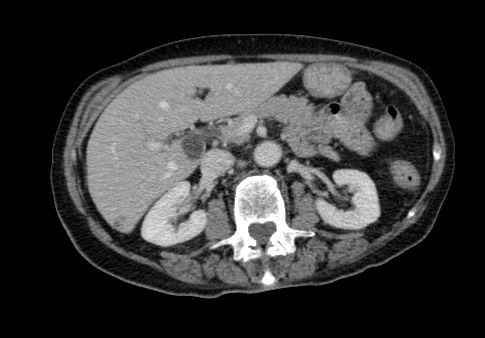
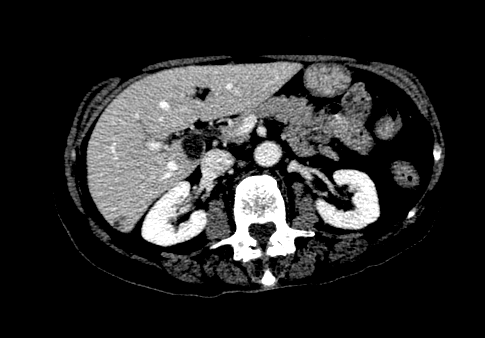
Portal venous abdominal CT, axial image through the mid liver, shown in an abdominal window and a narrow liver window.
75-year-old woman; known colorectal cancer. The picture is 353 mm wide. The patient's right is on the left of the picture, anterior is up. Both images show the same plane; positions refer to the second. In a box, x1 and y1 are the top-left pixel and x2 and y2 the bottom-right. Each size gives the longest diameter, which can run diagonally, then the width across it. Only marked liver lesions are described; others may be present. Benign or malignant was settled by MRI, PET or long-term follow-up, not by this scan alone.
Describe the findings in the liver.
Markedly hypoattenuating lesion in the liver, about 18 by 15 mm.
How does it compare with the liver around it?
It has about 90 HU lower attenuation than the background liver (5 versus 95 HU).
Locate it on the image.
Location on the image: x1=182 y1=133 x2=203 y2=158.
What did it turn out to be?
It proved benign.